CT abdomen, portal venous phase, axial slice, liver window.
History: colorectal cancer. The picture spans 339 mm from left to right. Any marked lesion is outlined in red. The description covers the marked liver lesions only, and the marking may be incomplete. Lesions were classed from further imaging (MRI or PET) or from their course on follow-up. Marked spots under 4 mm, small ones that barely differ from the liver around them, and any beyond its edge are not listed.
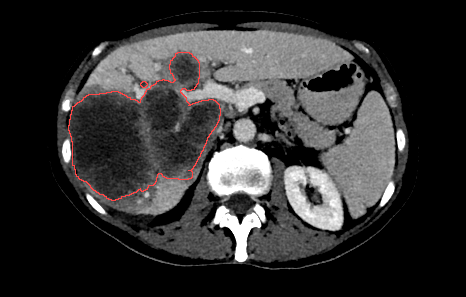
There is a heterogeneous lesion mainly in the right lobe, measuring about 121 by 98 mm. It measures mostly 20 to 55 HU, relative to about 110 HU in the background liver. It proved malignant.